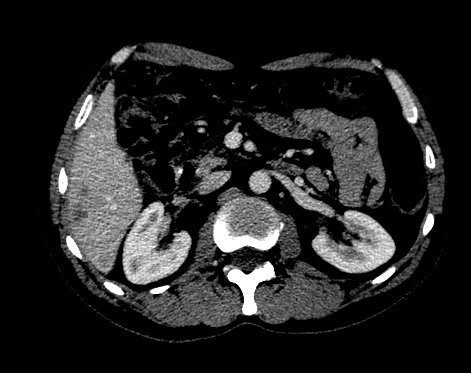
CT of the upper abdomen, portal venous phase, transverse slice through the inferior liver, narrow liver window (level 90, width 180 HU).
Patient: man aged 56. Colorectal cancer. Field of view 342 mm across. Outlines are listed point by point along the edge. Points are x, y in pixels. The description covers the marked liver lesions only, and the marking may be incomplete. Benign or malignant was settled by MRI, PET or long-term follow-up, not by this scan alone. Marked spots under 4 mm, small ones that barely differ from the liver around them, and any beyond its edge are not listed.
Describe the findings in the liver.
Hypoattenuating lesion in the right lobe, inferiorly, about 13 by 11 mm.
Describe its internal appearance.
It measures about 55 HU relative to about 90 HU in the background liver.
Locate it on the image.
Its outline runs through (77, 205) (80, 205) (82, 210) (86, 212) (87, 216) (82, 218) (80, 222) (75, 223) (72, 222) (71, 213).
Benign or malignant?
On further imaging or long-term follow-up, it proved benign.